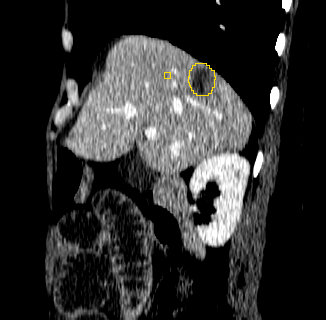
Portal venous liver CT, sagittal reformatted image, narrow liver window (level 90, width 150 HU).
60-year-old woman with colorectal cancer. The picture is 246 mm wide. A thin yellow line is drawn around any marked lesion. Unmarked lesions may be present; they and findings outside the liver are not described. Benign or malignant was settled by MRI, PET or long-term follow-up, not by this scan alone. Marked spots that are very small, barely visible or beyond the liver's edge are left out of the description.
{"findings": "Hypoattenuating focal lesion in the right lobe, subcapsular, about 24 x 19 mm.", "appearance": "It measures about 50 HU relative to about 100 HU in the background liver.", "impression": "Hypoattenuating focal lesion in the right lobe, 24 mm on this plane.", "outcome": "It proved malignant."}